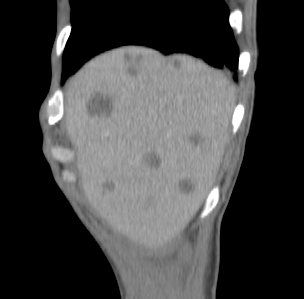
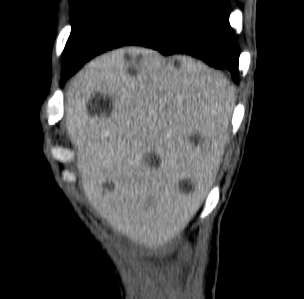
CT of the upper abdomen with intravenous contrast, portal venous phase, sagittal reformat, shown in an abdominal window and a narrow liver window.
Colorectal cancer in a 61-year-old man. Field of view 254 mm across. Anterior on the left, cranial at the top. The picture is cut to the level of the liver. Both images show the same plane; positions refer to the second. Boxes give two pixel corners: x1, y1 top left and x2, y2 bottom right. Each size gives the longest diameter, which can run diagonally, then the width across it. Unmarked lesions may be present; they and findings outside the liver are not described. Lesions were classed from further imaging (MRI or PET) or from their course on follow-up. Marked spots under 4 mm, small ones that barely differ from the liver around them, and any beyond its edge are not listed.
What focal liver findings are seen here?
At least seven marked liver lesions are seen on this plane.
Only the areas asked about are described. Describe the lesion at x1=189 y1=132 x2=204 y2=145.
Hypoattenuating lesion in the right liver lobe, about 13 by 11 mm. It measures about 45 HU relative to about 90 HU in the background liver. It proved to be malignant.
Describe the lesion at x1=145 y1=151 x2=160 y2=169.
Rounded hypoattenuating focal lesion in the right lobe, about 15 by 13 mm. It measures about 40 HU relative to about 90 HU in the background liver. It was classed as malignant.
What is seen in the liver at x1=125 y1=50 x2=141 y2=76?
Hypoattenuating lesion in the right hepatic lobe, about 22 by 14 mm. It measures about 60 HU relative to about 95 HU in the background liver. It was classed as malignant.